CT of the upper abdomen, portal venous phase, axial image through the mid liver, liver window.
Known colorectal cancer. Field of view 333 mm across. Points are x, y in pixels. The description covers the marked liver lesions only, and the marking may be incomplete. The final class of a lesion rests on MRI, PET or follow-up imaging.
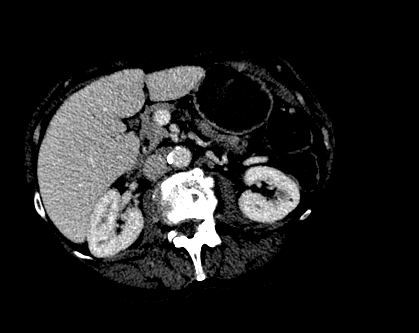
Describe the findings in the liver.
No focal lesion was marked in the liver shown. Liver attenuation is about 120 HU.